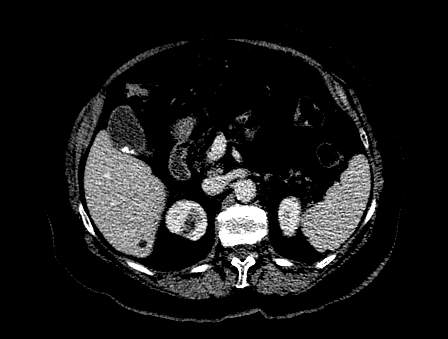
CT abdomen, portal venous phase, three planes through one lesion, narrow liver window (level 70, width 180 HU).
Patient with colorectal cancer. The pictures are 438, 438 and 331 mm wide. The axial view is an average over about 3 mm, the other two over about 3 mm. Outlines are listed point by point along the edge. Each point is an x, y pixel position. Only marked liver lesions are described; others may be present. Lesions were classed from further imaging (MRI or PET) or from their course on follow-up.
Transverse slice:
There is a hypoattenuating focal lesion in the right lobe, inferiorly, posteriorly, measuring about 13 by 10 mm. Its attenuation is about 5 HU; the background liver is about 85 HU. It is well defined. Its outline runs through (137, 239) (142, 239) (147, 241) (148, 242) (147, 245) (142, 249) (136, 247) (135, 245) (137, 243) (138, 240).
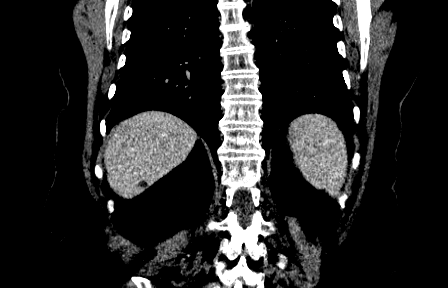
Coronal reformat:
12 by 8 mm. Its outline runs through (140, 180) (145, 180) (146, 182) (148, 182) (148, 185) (145, 187) (140, 187) (138, 185) (136, 185) (137, 182) (139, 182).
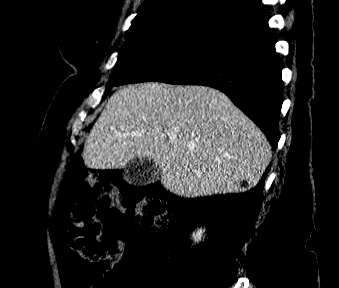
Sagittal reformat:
13 by 9 mm. Outline: (239, 180) (247, 180) (249, 182) (249, 183) (246, 184) (248, 187) (237, 187) (237, 186) (240, 185).
Impression: The lesion has a longest axial diameter of 13 mm over all slices and a craniocaudal extent of 8 mm; its volume is about 0.55 mL.
Result of further work-up: Benign.